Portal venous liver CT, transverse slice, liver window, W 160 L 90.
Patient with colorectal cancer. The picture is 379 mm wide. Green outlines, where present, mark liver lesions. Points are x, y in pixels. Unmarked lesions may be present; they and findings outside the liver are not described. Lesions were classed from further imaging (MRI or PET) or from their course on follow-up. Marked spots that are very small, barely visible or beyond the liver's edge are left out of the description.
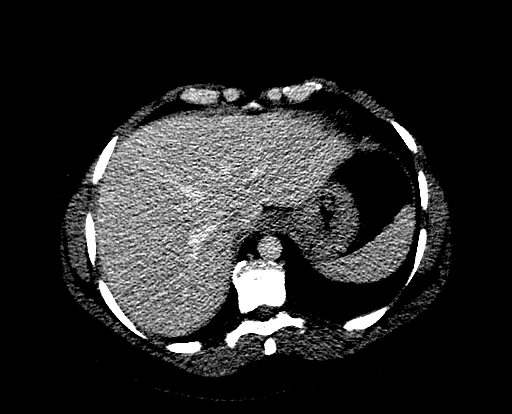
Description: No liver lesion is outlined on this slice.